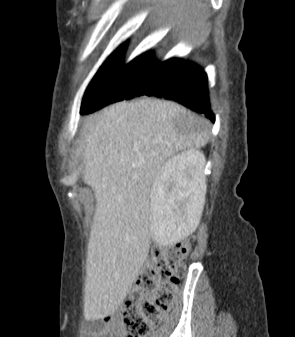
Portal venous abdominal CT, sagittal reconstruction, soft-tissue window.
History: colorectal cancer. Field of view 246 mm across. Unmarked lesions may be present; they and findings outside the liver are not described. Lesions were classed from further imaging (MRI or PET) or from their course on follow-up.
Ovoid hypoattenuating mass in the right lobe, subcapsular, about 30 x 20 mm. It has about 35 HU lower attenuation than the background liver (65 versus 100 HU). It proved to be malignant.